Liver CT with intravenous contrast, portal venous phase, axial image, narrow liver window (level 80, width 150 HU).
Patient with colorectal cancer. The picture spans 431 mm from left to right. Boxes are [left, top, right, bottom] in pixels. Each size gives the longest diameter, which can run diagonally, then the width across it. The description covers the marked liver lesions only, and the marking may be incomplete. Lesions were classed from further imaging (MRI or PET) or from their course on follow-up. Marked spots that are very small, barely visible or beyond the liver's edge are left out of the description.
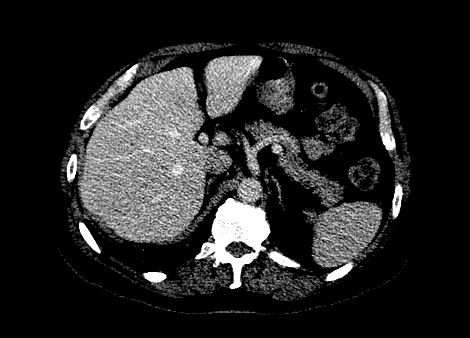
No focal liver lesion is marked on this slice. The liver measures about 95 HU.